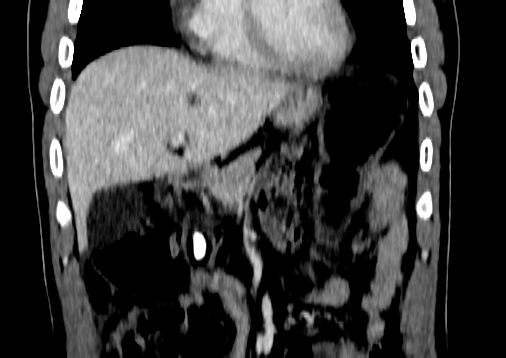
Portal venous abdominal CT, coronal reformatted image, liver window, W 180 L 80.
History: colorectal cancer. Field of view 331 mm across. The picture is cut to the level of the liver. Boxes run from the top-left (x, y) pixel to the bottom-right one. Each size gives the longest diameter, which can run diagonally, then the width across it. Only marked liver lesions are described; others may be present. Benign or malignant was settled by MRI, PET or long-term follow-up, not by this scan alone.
Liver: This plane shows a hypoattenuating lesion of about 12 by 9 mm in the liver. It measures about 60 HU relative to about 110 HU in the background liver. Location on the image: (188, 89) to (200, 106).
Summary: Hypoattenuating lesion in the liver, 12 mm on this plane.
Outcome: It was classed as benign on MRI, PET or follow-up.